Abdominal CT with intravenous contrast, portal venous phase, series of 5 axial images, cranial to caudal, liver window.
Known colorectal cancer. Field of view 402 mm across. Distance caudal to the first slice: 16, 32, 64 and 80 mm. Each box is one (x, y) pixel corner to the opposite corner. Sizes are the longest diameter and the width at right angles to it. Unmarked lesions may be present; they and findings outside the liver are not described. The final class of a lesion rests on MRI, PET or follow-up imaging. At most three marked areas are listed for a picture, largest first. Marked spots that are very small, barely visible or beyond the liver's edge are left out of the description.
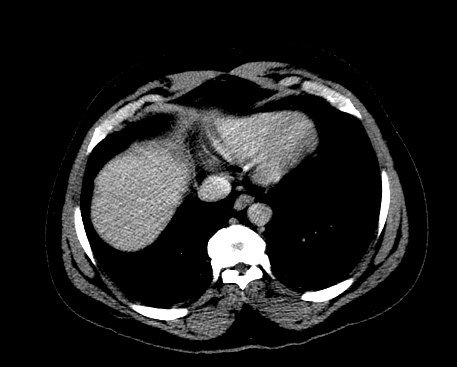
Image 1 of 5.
No liver lesion is outlined on this slice.
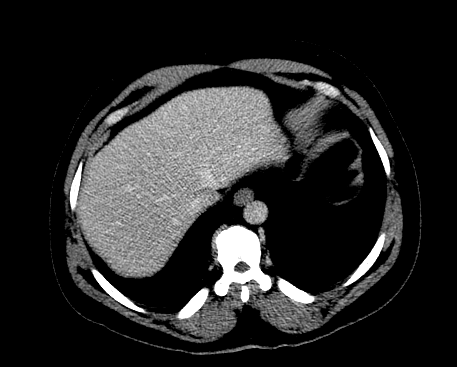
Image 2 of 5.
No liver lesion was outlined on this slice.
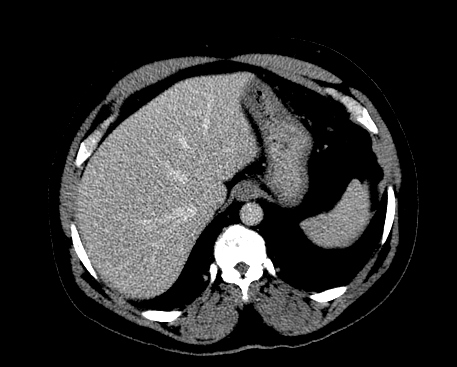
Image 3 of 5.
No focal lesion was marked in the liver shown.
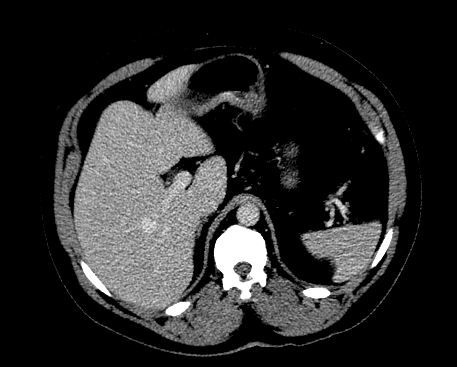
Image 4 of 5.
No focal liver lesion is marked on this slice.
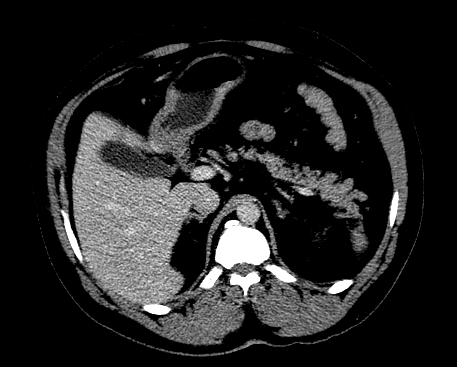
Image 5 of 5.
No focal lesion was marked in the liver shown.
Summary: No focal liver lesion, benign or malignant, was marked in this scan.